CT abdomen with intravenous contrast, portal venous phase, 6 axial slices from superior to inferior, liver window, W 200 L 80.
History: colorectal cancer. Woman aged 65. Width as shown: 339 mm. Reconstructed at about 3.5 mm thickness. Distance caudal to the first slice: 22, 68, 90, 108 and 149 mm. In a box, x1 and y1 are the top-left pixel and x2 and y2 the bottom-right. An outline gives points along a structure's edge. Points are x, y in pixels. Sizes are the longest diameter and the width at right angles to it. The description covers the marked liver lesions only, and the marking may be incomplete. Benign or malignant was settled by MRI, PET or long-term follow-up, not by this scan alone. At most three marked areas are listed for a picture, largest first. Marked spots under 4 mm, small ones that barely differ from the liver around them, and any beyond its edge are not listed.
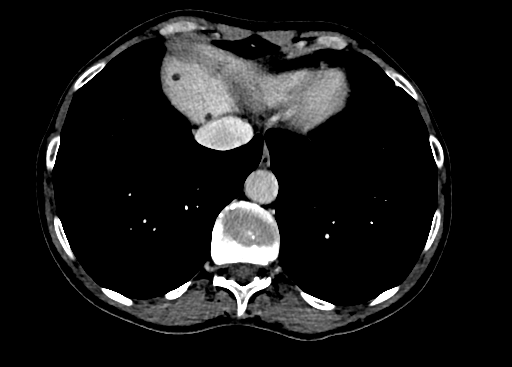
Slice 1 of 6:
Two marked liver lesions are seen on this slice. (1) 7 mm hypoattenuating lesion in the liver, near the hepatic dome, within x1=172 y1=72 x2=182 y2=82. (2) Hypoattenuating lesion, 5 mm, in the liver, near the hepatic dome, within x1=206 y1=113 x2=212 y2=118. They are under 1 cm, too small to characterize on CT.
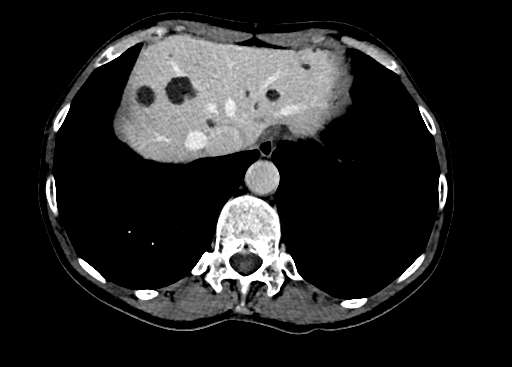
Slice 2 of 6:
At least eight marked liver lesions are seen on this slice. (1) Round markedly hypoattenuating lesion, 18 x 17 mm, in the liver, within x1=167 y1=77 x2=194 y2=104. (2) Round markedly hypoattenuating lesion, 14 x 13 mm, in the liver, within x1=136 y1=85 x2=155 y2=106. (3) Rounded markedly hypoattenuating lesion, 10 x 8 mm, in the left hepatic lobe, within x1=266 y1=89 x2=280 y2=101. Lesion 1's attenuation is about 10 HU; the background liver is about 115 HU. Its margin is well defined.
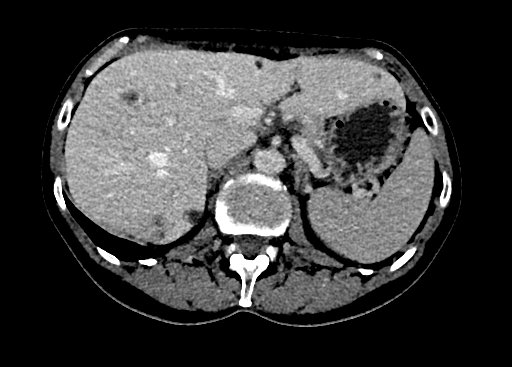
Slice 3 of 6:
Five marked liver lesions are seen on this slice. (1) Hypoattenuating lesion, 9 mm, in the liver, subcapsular, with the slice passing through its inferior margin, within x1=187 y1=209 x2=200 y2=222. (2) Hypoattenuating focal lesion, 7 mm, in the left liver lobe, within x1=372 y1=72 x2=381 y2=80. (3) 7 mm hypoattenuating lesion in the left lobe, within x1=255 y1=61 x2=263 y2=69. Lesions 2 and 3 are under 1 cm, too small to characterize on CT.
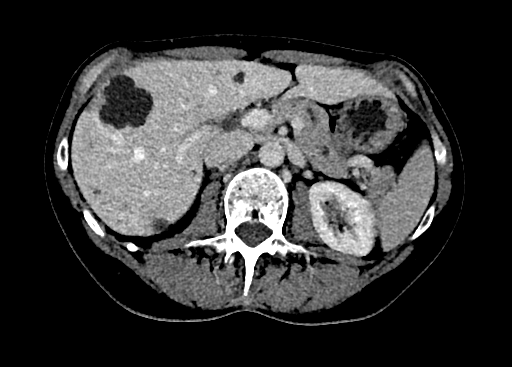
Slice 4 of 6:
This slice shows three marked liver lesions. (1) Markedly hypoattenuating lesion, 36 x 36 mm, in the right liver lobe, within x1=102 y1=74 x2=153 y2=125. (2) 12 x 8 mm oval hypoattenuating lesion in the right lobe, posteriorly, subcapsular, with the slice passing through its inferior margin, within x1=153 y1=218 x2=168 y2=232. (3) Hypoattenuating lesion, 9 x 7 mm, in the left liver lobe, within x1=235 y1=71 x2=244 y2=83. Lesion 1's attenuation is about 10 HU; the background liver is about 110 HU. It is well defined.
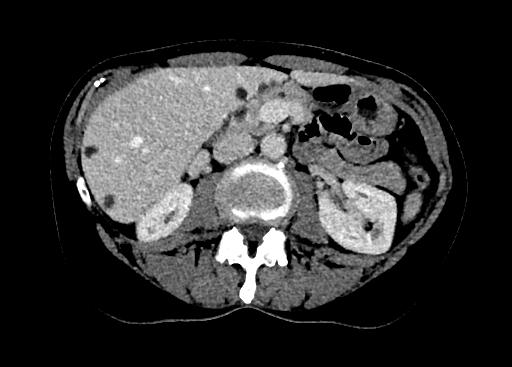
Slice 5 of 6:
This slice shows four marked liver lesions. (1) Hypoattenuating focal lesion, 8 mm, in the right hepatic lobe, within x1=84 y1=146 x2=96 y2=156. (2) 12 x 5 mm hypoattenuating focal lesion in the left lobe, with the slice passing through its inferior margin, outline 272,77 275,80 274,84 264,89 260,89 261,84 263,82 269,84. (3) Hypoattenuating lesion, 8 x 6 mm, in the right lobe, posteriorly, with the slice passing through its inferior margin, within x1=104 y1=194 x2=112 y2=205. Lesion 1 is too small to characterize on this CT alone.
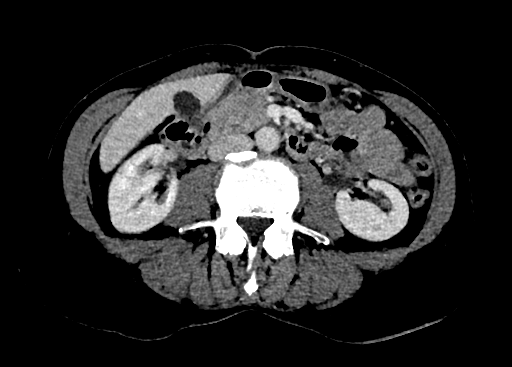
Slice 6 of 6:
A markedly hypoattenuating lesion is seen in the liver; it measures about 20 x 14 mm on this slice. Its attenuation is about 10 HU; the background liver is about 110 HU. It is well defined. It lies within x1=173 y1=91 x2=200 y2=113.
Summary: Disseminated liver lesions, more than 15 in both lobes. The largest has a longest axial diameter of 45 mm over all slices and a craniocaudal extent of 36 mm; its volume is about 19 mL.
Outcome: On further imaging or long-term follow-up, all of them proved benign.